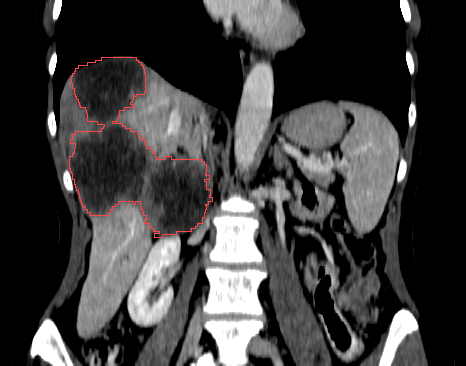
Liver CT, portal venous phase, coronal reformatted image, narrow liver window (level 100, width 200 HU).
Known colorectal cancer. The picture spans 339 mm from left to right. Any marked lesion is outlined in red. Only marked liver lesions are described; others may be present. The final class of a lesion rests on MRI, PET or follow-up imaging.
Findings: Heterogeneous lesion mainly in the right lobe, extending to the liver capsule, about 145 x 97 mm. Its attenuation varies from about 20 to 50 HU, relative to about 100 HU in the background liver.
Impression: Heterogeneous lesion mainly in the right lobe, 145 mm on this plane.
Final classification: Malignant.